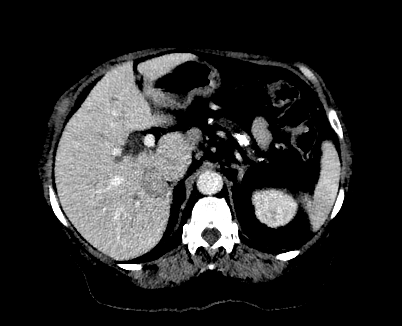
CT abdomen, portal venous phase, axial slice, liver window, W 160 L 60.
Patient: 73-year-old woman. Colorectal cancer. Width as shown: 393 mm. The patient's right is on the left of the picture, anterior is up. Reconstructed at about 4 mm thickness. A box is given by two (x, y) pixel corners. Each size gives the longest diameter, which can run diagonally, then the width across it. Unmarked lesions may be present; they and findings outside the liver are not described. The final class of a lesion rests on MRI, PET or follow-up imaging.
A mildly hypoattenuating lesion is seen in the liver; it measures about 3.4 x 2.3 cm on this slice. Its attenuation is about 70 HU; the background liver is about 85 HU. It lies within (143, 168)-(170, 198). MRI, PET or follow-up imaging showed it to be benign.